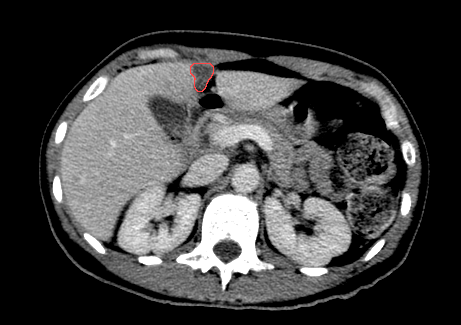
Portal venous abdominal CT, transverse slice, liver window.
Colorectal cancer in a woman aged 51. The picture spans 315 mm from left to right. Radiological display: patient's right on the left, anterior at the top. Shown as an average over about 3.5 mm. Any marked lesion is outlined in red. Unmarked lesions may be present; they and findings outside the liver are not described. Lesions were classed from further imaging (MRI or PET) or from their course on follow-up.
Liver: An ovoid hypoattenuating lesion is seen in the left liver lobe, subcapsular; it measures about 19 x 14 mm on this slice. Its attenuation is about 45 HU; the adjacent liver is about 90 HU.
Conclusion: Ovoid hypoattenuating lesion in the left liver lobe, up to 19 mm here.
Result of further work-up: Benign.